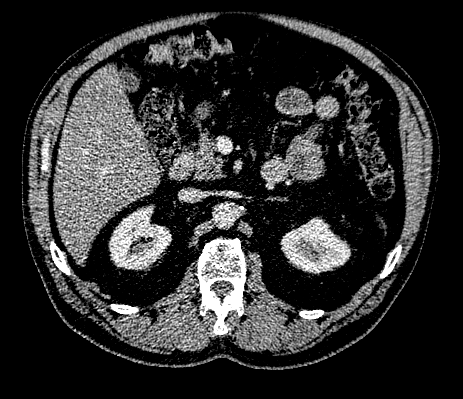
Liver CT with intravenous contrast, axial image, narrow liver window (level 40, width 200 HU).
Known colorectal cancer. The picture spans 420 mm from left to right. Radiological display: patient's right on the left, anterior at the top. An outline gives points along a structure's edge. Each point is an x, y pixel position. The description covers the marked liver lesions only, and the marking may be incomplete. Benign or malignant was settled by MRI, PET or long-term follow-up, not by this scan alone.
Liver: No focal lesion was marked in the liver shown.